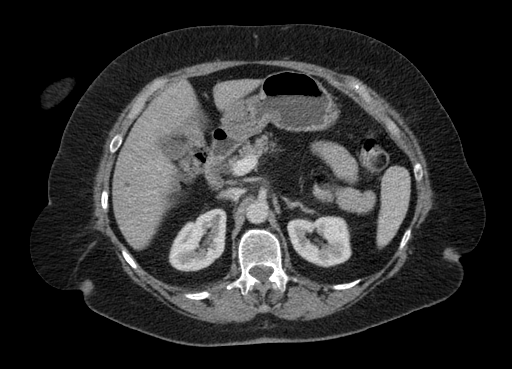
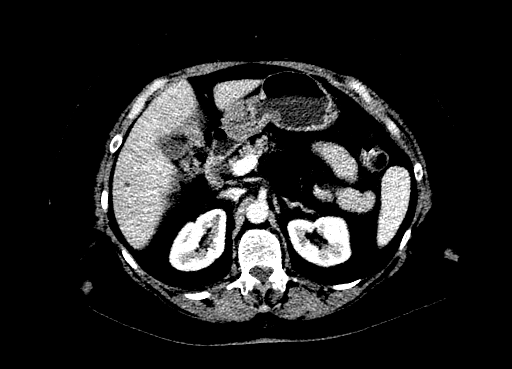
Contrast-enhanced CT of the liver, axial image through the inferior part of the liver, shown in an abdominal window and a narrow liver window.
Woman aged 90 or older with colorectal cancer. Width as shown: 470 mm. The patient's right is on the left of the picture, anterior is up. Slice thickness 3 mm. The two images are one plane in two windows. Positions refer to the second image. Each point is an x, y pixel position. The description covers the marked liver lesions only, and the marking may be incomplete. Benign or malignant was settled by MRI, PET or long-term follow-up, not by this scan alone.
There is a hypoattenuating focal lesion in the right liver lobe, inferiorly, measuring about 5 by 3 mm. It is too small to characterize on this CT alone. Location on the image: (126, 184). MRI, PET or follow-up imaging showed it to be benign.